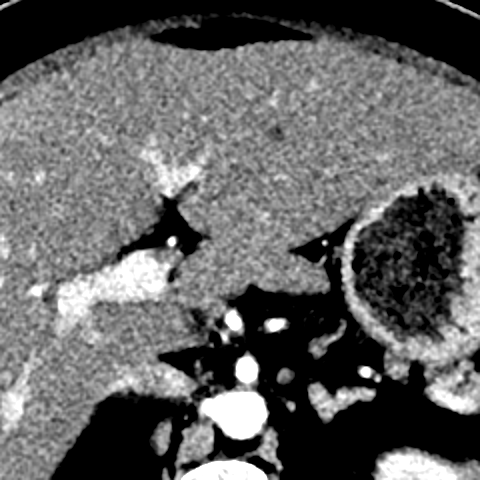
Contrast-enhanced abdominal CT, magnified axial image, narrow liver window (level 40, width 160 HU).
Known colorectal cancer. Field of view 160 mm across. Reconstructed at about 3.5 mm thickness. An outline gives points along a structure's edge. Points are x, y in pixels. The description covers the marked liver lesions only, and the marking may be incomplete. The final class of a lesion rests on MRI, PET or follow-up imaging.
- Findings: This slice shows a hypoattenuating focal lesion of about 0.5 cm in the left liver lobe.
- Appearance: It is too small to characterize on this CT alone.
- Position: Its outline runs through 270,128 281,128 281,139 272,139.
- Impression: Hypoattenuating focal lesion in the left liver lobe, up to 0.5 cm here.
- Outcome: MRI, PET or follow-up imaging showed it to be benign.